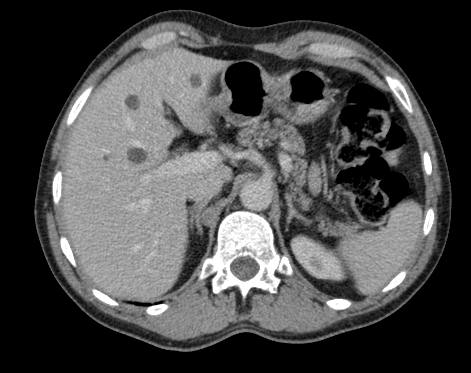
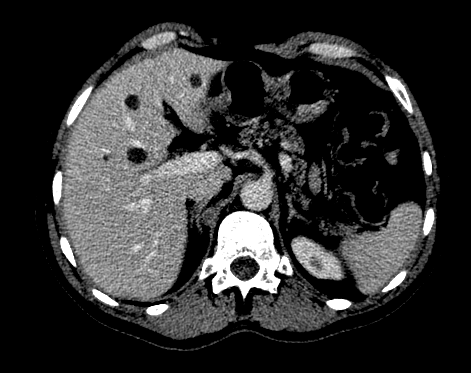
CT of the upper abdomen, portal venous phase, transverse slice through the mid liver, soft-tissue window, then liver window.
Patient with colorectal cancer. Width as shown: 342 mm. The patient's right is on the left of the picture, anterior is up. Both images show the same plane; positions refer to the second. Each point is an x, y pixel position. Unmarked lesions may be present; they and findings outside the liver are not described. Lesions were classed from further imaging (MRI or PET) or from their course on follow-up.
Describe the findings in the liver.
Four marked liver lesions are seen on this slice.
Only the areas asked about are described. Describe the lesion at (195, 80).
Hypoattenuating lesion in the liver, about 9 mm. It is too small to characterize on this CT alone. On further imaging or long-term follow-up, it proved benign.
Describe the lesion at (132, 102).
Round markedly hypoattenuating lesion in the right lobe, anteriorly, about 10 by 10 mm. It measures about 10 HU relative to about 105 HU in the background liver. Its margin is well defined. It proved to be benign.
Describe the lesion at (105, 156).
Hypoattenuating lesion in the right lobe, about 5 mm. It is too small to characterize on this CT alone. It proved benign.